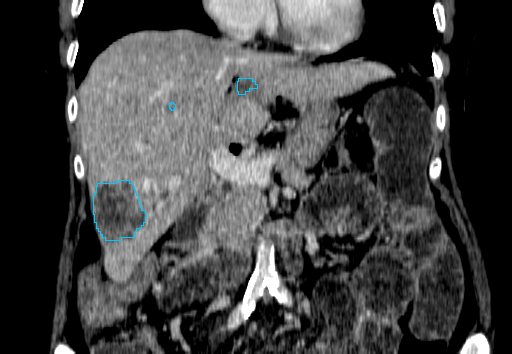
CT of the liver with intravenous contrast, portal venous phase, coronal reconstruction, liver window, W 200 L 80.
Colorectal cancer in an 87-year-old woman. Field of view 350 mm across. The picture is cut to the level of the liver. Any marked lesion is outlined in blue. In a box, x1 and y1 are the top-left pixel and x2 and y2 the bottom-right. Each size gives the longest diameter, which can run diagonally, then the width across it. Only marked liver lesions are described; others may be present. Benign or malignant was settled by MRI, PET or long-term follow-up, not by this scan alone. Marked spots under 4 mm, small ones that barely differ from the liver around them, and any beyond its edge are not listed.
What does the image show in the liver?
This plane shows at least two marked liver lesions.
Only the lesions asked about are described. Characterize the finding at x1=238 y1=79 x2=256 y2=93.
Hypoattenuating focal lesion in the left hepatic lobe, about 13 x 10 mm. This is a plane through the anterior margin of the lesion. Its attenuation is about 45 HU; the background liver is about 80 HU. It proved to be malignant.
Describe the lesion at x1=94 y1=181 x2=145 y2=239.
Heterogeneous mass lesion in the right liver lobe, about 42 x 37 mm. Its attenuation varies from about 30 to 65 HU, relative to about 95 HU in the background liver. It proved to be malignant.